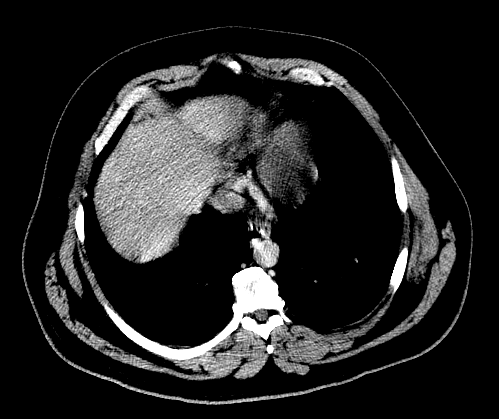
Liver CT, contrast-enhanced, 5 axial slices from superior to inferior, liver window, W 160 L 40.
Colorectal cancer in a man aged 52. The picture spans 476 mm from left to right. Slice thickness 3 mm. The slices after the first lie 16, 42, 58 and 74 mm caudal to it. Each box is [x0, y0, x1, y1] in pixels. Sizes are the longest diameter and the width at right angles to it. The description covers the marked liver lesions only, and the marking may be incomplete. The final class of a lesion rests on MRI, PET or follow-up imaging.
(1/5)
No liver lesion is outlined on this slice.
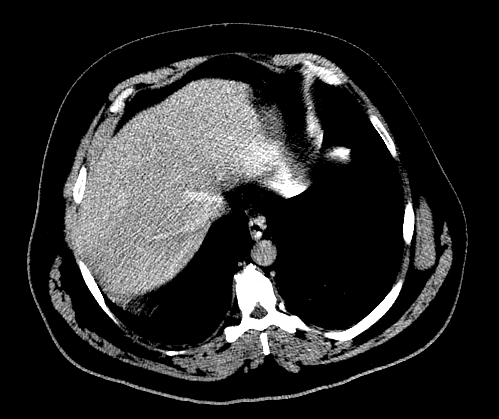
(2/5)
A hypoattenuating focal lesion is seen in the liver; it measures about 10 x 6 mm on this slice. It lies within [192, 185, 201, 192].
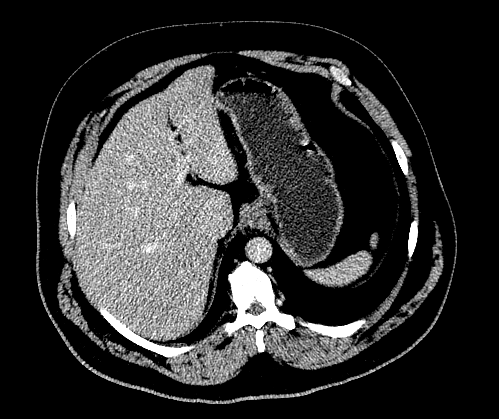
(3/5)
No liver lesion is outlined on this slice.
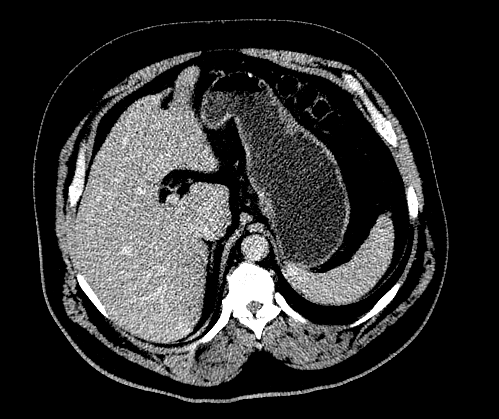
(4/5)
No focal liver lesion is marked on this slice.
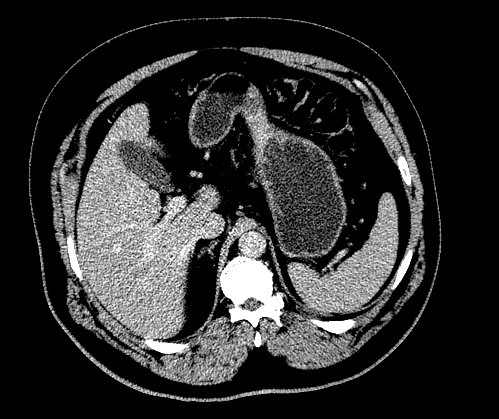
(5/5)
No liver lesion is outlined on this slice.
Impression: The scan shows one marked liver lesion.
Outcome: Benign.